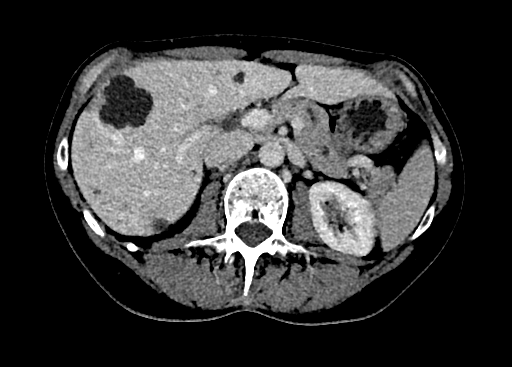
CT of the upper abdomen with intravenous contrast, portal venous phase, axial image, liver window.
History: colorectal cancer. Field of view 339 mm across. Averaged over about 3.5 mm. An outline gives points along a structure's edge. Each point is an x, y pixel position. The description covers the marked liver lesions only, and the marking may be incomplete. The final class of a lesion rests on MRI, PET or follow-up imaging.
Three marked liver lesions are seen on this slice. (1) Markedly hypoattenuating lesion, 3.6 x 3.6 cm, in the right liver lobe, outline 125,74 133,78 134,88 144,90 149,93 153,99 153,105 145,114 141,124 126,122 122,125 115,125 102,116 102,110 107,105 102,95 105,86 118,75. (2) Hypoattenuating lesion, 1.2 x 0.8 cm, about 30 HU, in the right lobe, posteriorly, subcapsular, with the slice passing through its inferior margin, outline 162,218 168,222 167,225 163,230 154,232 154,223 156,220. (3) Hypoattenuating lesion, 0.9 x 0.7 cm, in the left liver lobe, outline 238,71 243,72 244,80 242,83 235,81 235,76. Lesion 1 has about 100 HU lower attenuation than the background liver (10 versus 110 HU). It is well circumscribed. All of them were classed as benign on MRI, PET or follow-up.